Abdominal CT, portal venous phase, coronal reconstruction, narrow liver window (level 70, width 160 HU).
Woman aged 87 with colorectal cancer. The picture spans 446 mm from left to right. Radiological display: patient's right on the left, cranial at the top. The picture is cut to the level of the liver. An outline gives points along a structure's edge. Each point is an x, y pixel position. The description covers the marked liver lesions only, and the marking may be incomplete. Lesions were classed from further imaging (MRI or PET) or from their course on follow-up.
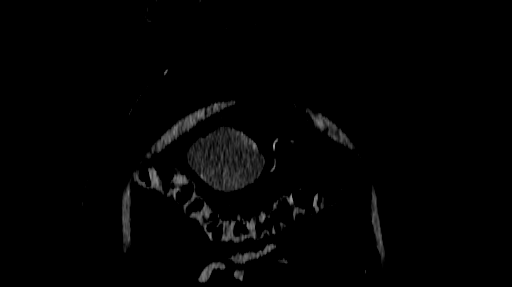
{"findings": "This plane shows a lesion of about 6.7 x 5.6 cm in the left liver lobe, extending to the liver capsule.", "position": "Its outline runs through 222,126 239,129 239,132 246,135 248,141 255,145 257,153 263,155 261,157 264,166 249,185 212,187 200,178 199,172 195,171 189,159 191,145 196,145 201,138 208,138 211,131 221,129.", "impression": "Lesion in the left liver lobe, 6.7 cm on this plane.", "outcome": "Malignant."}